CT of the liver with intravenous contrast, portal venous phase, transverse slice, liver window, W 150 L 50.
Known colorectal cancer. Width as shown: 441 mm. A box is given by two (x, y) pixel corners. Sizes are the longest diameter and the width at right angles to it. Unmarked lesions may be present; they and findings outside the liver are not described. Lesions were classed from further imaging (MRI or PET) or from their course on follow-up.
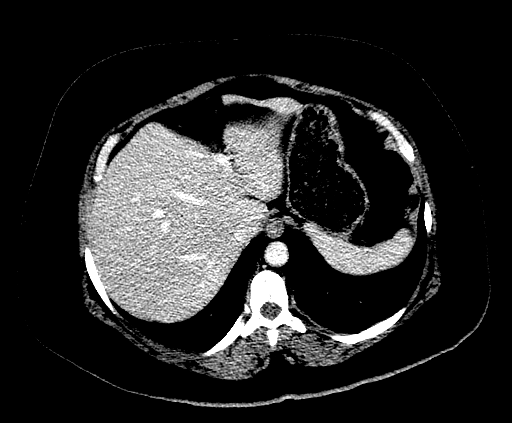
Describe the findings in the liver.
No focal lesion was marked in the liver shown. The liver measures about 85 HU.